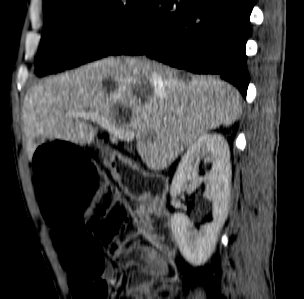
CT of the upper abdomen with intravenous contrast, portal venous phase, sagittal reformatted image, liver window.
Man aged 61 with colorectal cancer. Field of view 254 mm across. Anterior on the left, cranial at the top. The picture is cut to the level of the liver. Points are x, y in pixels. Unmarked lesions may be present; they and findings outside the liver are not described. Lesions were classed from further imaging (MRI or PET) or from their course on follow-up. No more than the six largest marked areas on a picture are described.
This plane shows seven marked liver lesions. (1) Hypoattenuating lesion, 23 x 18 mm, in the liver, at (122, 113). (2) Round hypoattenuating focal lesion, 21 x 18 mm, about 50 HU, in the liver, at (143, 89). (3) Rounded hypoattenuating lesion, 13 x 12 mm, about 30 HU, in the liver, at (110, 84). (4) 13 x 9 mm hypoattenuating lesion in the right liver lobe, subcapsular, about 40 HU, at (184, 76). (5) 8 mm hypoattenuating lesion in the right lobe, with the plane passing through its left margin, at (152, 135). (6) Hypoattenuating lesion, 6 mm, in the liver, at (38, 138). Lesion 6 is too small to characterize. Lesion 1's attenuation is about 40 HU; the background liver is about 90 HU. All of them proved to be malignant.